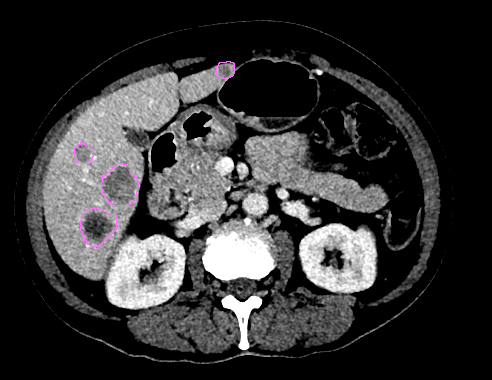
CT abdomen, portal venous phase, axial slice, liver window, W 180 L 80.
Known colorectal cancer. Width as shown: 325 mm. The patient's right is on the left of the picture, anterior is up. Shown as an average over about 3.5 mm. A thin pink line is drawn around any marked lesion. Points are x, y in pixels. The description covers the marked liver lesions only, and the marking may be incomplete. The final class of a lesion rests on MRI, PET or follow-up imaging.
Description: Four focal liver lesions are marked on this slice. (1) Rounded hypoattenuating lesion, 28 by 25 mm, in the right liver lobe, at (119, 186). (2) 25 by 22 mm heterogeneous lesion in the right hepatic lobe, mostly 30 to 60 HU, at (96, 225). (3) Rounded hypoattenuating focal lesion, 13 by 12 mm, in the right hepatic lobe, at (83, 153). (4) 9 by 7 mm hypoattenuating lesion in the left lobe, subcapsular, at (224, 70). Lesion 4 is under 1 cm, too small to characterize on CT. Lesion 1 has about 35 HU lower attenuation than the background liver (70 versus 105 HU).
IMPRESSION: Four liver lesions in both lobes, the largest 28 mm on this slice.
Outcome: All of them were malignant.